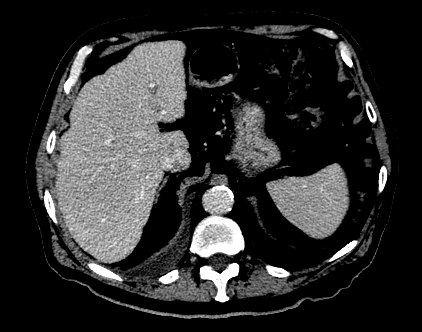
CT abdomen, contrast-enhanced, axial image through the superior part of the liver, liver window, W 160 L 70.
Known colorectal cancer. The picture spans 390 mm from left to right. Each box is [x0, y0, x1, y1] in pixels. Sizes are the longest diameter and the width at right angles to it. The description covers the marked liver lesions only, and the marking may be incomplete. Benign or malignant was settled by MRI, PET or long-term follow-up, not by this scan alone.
Findings: No liver lesion is outlined on this slice. Liver attenuation is about 90 HU.